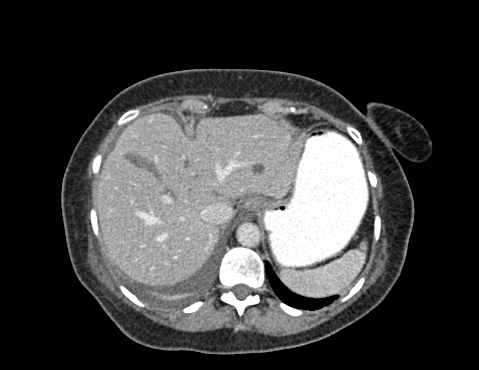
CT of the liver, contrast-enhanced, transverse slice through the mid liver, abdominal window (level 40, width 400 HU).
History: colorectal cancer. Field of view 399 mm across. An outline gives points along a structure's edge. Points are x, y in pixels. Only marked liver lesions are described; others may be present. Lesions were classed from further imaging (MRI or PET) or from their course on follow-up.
- Findings: An ovoid markedly hypoattenuating lesion is seen in the left liver lobe; it measures about 13 by 10 mm on this slice.
- Appearance: It has about 90 HU lower attenuation than the background liver (10 versus 100 HU). Its margin is well defined.
- Position: Its outline runs through 257,162 265,165 266,167 263,172 259,174 254,174 252,173 251,170 253,165.
- Impression: Ovoid markedly hypoattenuating lesion of 13 mm in the left liver lobe.
- Outcome: Benign.